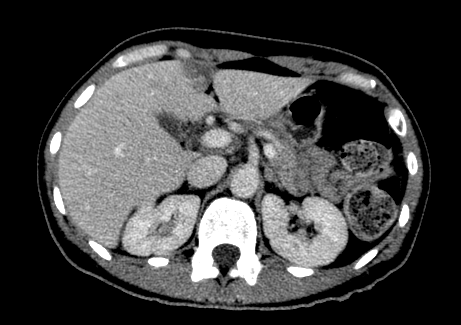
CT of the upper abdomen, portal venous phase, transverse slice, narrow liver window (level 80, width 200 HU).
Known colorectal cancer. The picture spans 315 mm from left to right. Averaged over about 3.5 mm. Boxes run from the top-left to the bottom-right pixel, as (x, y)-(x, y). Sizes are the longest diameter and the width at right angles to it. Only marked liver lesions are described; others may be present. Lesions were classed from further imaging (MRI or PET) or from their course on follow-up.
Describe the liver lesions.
An ovoid heterogeneous lesion is seen in the left hepatic lobe; it measures about 24 x 17 mm on this slice.
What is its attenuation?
It measures mostly 45 to 70 HU, relative to about 105 HU in the background liver.
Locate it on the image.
Position: (183, 59)-(213, 89).
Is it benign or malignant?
It proved benign.